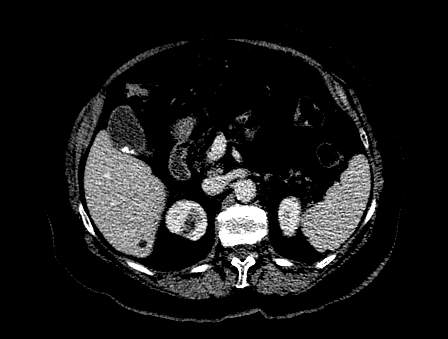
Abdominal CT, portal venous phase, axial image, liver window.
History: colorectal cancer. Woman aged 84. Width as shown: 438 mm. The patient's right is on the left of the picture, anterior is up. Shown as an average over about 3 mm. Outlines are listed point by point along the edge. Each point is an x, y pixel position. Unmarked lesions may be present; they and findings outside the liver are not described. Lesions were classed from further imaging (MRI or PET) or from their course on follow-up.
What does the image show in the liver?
Hypoattenuating lesion in the right lobe, inferiorly, posteriorly, about 13 by 10 mm.
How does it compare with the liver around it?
It has about 80 HU lower attenuation than the background liver (5 versus 85 HU). It is well circumscribed.
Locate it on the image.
Outline: 137,239 142,239 147,241 148,242 147,245 142,249 136,247 135,245 137,243 138,240.
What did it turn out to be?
It was classed as benign on MRI, PET or follow-up.